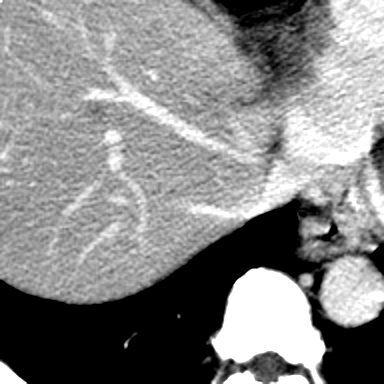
Portal venous abdominal CT, magnified axial image, liver window, W 200 L 50.
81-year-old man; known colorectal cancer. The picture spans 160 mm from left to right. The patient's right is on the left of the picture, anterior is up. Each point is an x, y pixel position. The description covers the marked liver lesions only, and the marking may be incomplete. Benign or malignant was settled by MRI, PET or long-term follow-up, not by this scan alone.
Description: A round hypoattenuating lesion is seen in the right liver lobe; it measures about 1.1 x 0.9 cm on this slice. It has about 20 HU lower attenuation than the background liver (55 versus 75 HU). It lies at (95, 112).
Summary: Round hypoattenuating lesion in the right liver lobe, up to 1.1 cm here.
Final class: Malignant lesion.